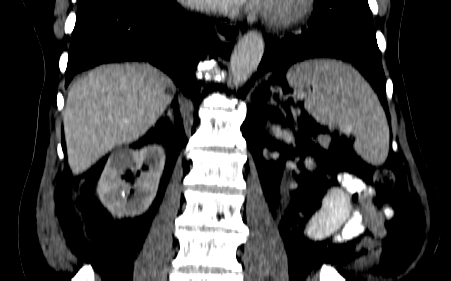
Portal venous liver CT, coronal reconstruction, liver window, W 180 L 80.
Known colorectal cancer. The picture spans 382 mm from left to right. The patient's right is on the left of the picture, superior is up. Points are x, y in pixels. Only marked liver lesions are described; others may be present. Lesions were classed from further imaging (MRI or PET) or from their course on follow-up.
Liver: A hypoattenuating lesion is seen in the right lobe; it measures about 8 mm on this plane. It is under 1 cm, too small to characterize on CT. It lies at (169, 90).
Summary: Hypoattenuating lesion in the right lobe, 8 mm on this plane.
Outcome: MRI, PET or follow-up imaging showed it to be benign.